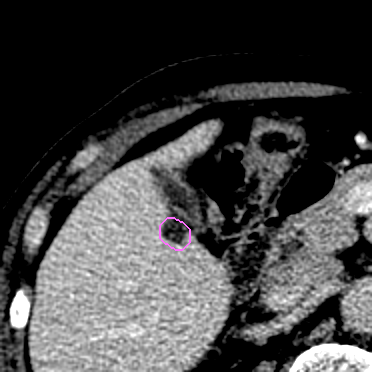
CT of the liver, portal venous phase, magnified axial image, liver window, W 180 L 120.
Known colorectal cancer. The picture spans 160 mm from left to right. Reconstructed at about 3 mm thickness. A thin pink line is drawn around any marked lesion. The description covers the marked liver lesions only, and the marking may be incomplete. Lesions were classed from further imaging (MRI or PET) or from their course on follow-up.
Oval hypoattenuating focal lesion in the right liver lobe, about 1.1 x 0.8 cm. It has about 95 HU lower attenuation than the background liver (55 versus 150 HU). Its margin is well defined. MRI, PET or follow-up imaging showed it to be benign.